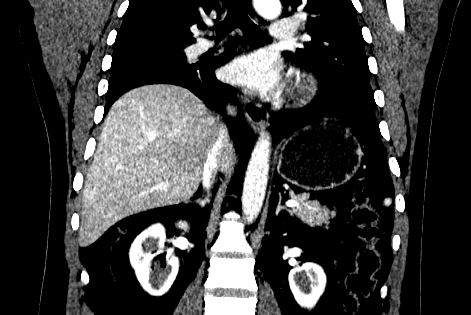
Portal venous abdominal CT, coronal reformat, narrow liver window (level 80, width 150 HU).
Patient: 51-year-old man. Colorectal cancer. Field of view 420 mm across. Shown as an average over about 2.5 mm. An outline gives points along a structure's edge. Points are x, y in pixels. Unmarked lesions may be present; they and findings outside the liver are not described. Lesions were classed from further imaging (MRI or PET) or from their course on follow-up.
Liver: No focal liver lesion is marked on this plane.